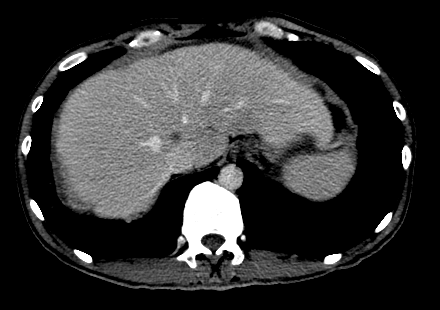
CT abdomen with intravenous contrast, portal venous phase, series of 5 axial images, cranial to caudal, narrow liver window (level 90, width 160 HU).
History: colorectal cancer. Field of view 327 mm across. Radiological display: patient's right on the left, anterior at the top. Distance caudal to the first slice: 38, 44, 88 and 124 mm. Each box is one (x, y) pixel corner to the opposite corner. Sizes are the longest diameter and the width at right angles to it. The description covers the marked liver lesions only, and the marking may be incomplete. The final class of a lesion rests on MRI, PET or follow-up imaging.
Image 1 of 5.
Oval hypoattenuating lesion in the liver, about 10 by 7 mm. Its attenuation is about 55 HU; the background liver is about 95 HU. Position: (168, 131) to (181, 140). It was classed as malignant.
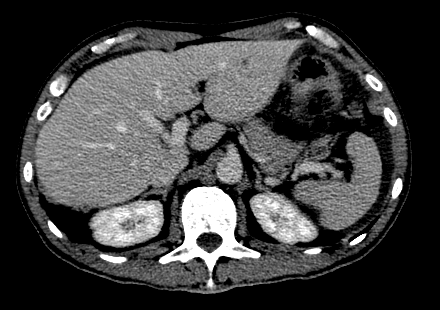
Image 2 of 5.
A hypoattenuating focal lesion is seen in the left liver lobe; it measures about 6 mm on this slice. It is too small to characterize. Position: (240, 58) to (247, 66). On further imaging or long-term follow-up, it proved malignant.
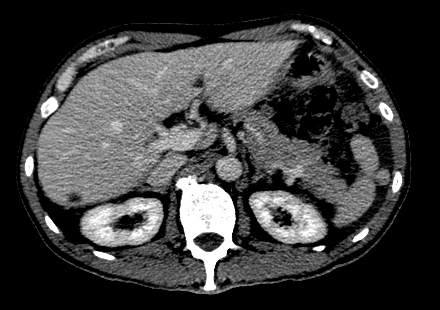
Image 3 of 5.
There is a hypoattenuating lesion in the right liver lobe, measuring about 11 by 9 mm. Its attenuation is about 40 HU; the background liver is about 95 HU. It lies within (67, 191) to (82, 202). It was classed as malignant.
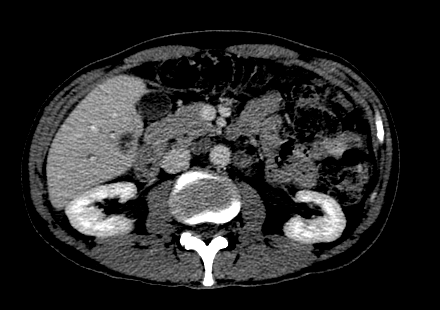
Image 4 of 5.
An oval hypoattenuating lesion is seen in the right lobe; it measures about 21 by 11 mm on this slice. Its attenuation is about 55 HU; the background liver is about 95 HU. Location on the image: (120, 129) to (135, 156). It proved malignant.
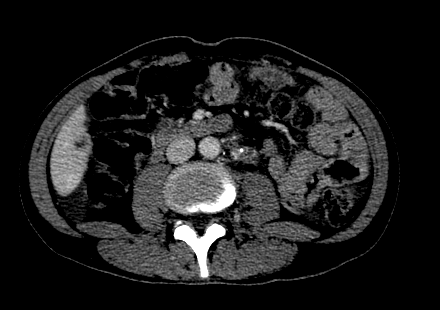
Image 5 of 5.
This slice shows a round hypoattenuating lesion of about 11 by 9 mm in the right liver lobe. It has about 50 HU lower attenuation than the adjacent liver (50 versus 100 HU). Position: (74, 138) to (88, 149). It proved malignant.
IMPRESSION: These slices show five marked liver lesions in both lobes. The largest has a longest axial diameter of 21 mm over all slices and a craniocaudal extent of 12 mm; its volume is about 1.6 mL.
Outcome: All of them were malignant.